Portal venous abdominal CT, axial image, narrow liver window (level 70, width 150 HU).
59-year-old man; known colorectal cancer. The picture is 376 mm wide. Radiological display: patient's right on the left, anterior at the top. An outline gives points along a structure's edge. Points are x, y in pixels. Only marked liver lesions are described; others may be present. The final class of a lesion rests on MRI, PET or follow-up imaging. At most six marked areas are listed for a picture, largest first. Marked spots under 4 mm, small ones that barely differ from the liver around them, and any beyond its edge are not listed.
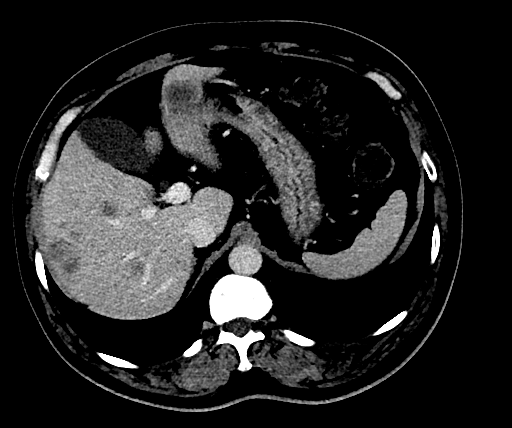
- Findings: At least five marked liver lesions are seen on this slice. (1) 25 x 25 mm hypoattenuating lesion in the liver, outline (185, 81) (191, 81) (199, 91) (199, 98) (195, 103) (196, 109) (183, 112) (173, 112) (168, 105) (168, 89) (174, 83). (2) Ovoid mildly hypoattenuating mass lesion, 30 x 21 mm, about 60 HU, in the right lobe, posteriorly, outline (58, 237) (62, 237) (75, 245) (75, 250) (80, 258) (80, 264) (76, 272) (66, 271) (62, 267) (62, 263) (56, 262) (50, 257) (48, 246) (52, 240). (3) 13 x 10 mm hypoattenuating lesion in the right lobe, about 55 HU, outline (105, 201) (112, 203) (117, 208) (118, 210) (115, 216) (111, 217) (104, 214). (4) 14 x 9 mm ovoid hypoattenuating lesion in the right liver lobe, posteriorly, about 60 HU, outline (136, 257) (140, 258) (145, 265) (142, 273) (139, 275) (133, 274) (133, 263). (5) Hypoattenuating focal lesion, 7 x 5 mm, in the right lobe, outline (60, 222) (65, 222) (67, 225) (63, 228) (59, 228) (58, 227). Lesion 5 is too small to characterize on this CT alone.
- Appearance: Lesion 1 has about 25 HU lower attenuation than the adjacent liver (40 versus 65 HU).
- Impression: Multiple liver lesions, up to 30 mm here. All are hypoattenuating to the liver.
- Outcome: All of them proved malignant.